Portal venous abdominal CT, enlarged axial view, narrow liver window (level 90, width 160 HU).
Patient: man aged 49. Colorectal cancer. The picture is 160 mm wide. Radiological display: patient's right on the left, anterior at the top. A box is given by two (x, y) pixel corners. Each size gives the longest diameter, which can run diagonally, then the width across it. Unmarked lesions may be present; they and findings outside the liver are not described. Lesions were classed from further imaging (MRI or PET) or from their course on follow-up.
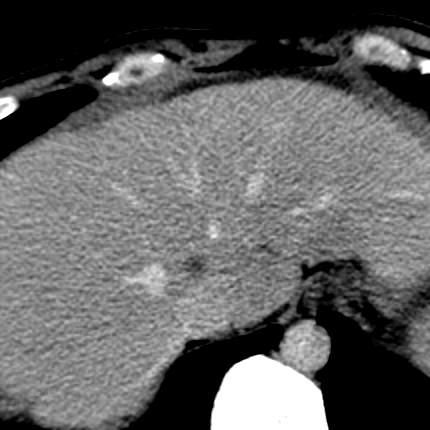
Liver: An ovoid hypoattenuating focal lesion is seen in the liver; it measures about 11 x 7 mm on this slice. It has about 40 HU lower attenuation than the background liver (55 versus 95 HU). Position: (180, 254)-(207, 273).
Summary: Ovoid hypoattenuating focal lesion of 11 mm in the liver.
Final classification: It proved malignant.